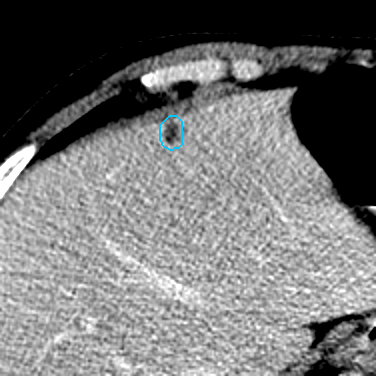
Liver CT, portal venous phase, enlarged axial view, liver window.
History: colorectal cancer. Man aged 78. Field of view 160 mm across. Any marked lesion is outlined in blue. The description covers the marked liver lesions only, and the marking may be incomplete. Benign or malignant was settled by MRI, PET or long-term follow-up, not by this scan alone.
This slice shows an ovoid markedly hypoattenuating lesion of about 11 x 6 mm in the liver. Its attenuation is about 15 HU; the background liver is about 85 HU. It is well defined. On further imaging or long-term follow-up, it proved benign.